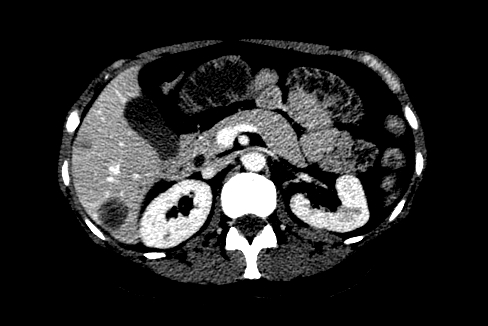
CT of the liver with intravenous contrast, portal venous phase, transverse slice, liver window, W 150 L 90.
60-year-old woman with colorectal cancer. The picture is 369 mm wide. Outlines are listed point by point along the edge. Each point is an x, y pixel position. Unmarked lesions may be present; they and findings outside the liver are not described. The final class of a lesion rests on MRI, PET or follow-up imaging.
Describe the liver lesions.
This slice shows a hypoattenuating lesion of about 26 x 24 mm in the right hepatic lobe, posteriorly.
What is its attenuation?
It has about 60 HU lower attenuation than the background liver (45 versus 105 HU).
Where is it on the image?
Its edge follows 110,199 117,199 123,201 129,209 128,217 125,219 119,231 113,231 106,228 103,225 99,215 99,210 102,204.
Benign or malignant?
MRI, PET or follow-up imaging showed it to be malignant.